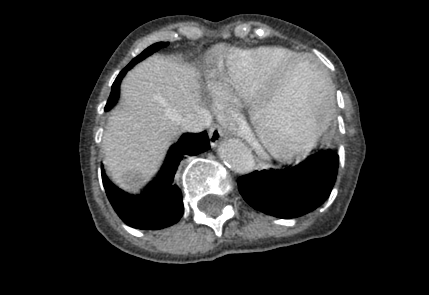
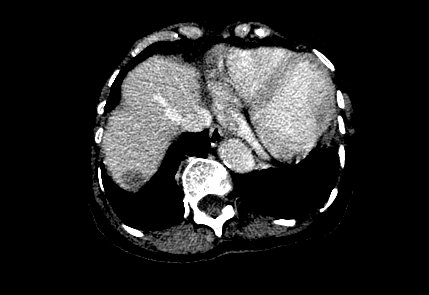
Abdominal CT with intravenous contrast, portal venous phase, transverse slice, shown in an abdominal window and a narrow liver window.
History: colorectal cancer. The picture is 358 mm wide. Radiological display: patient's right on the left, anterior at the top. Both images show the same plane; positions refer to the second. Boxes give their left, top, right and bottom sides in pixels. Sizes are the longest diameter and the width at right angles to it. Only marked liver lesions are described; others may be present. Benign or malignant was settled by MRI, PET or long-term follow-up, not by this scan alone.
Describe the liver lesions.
This slice shows a hypoattenuating focal lesion of about 22 x 19 mm in the right lobe, subcapsular.
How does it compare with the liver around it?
It measures about 60 HU relative to about 100 HU in the background liver.
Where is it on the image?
Its bounding box is left=119, top=169, right=145, bottom=192.
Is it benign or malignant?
It was classed as malignant on MRI, PET or follow-up.